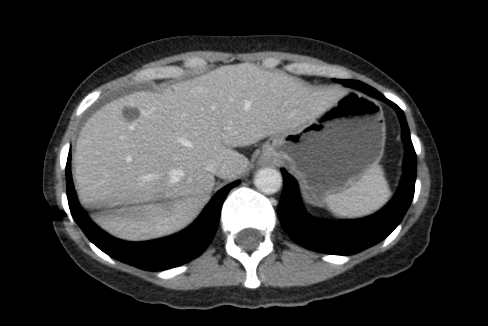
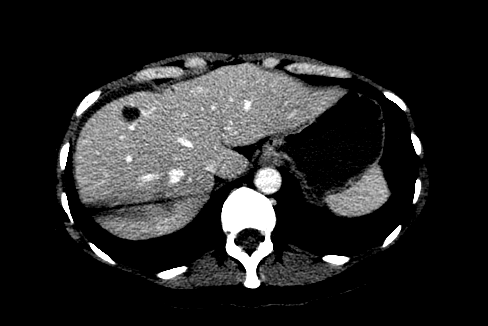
Portal venous CT of the liver, transverse slice through the superior part of the liver, soft-tissue window, then liver window.
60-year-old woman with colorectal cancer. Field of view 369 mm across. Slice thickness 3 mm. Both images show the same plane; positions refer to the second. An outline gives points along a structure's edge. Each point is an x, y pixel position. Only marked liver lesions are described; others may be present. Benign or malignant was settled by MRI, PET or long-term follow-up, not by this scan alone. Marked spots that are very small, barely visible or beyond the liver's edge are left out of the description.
FINDINGS: This slice shows at least two marked liver lesions. (1) 18 x 12 mm ovoid hypoattenuating lesion in the right hepatic lobe, posteriorly, outline 158,194 164,194 167,197 175,197 178,199 174,204 173,208 167,211 160,208 154,202. (2) 15 x 14 mm round hypoattenuating lesion in the right liver lobe, anteriorly, outline 124,106 131,106 138,109 139,117 133,123 128,123 123,120 121,116 121,110. Lesion 1 has about 40 HU lower attenuation than the adjacent liver (50 versus 90 HU).
Conclusion: Multiple liver lesions in the right lobe, up to 18 mm here.
Result of further work-up: Lesion 1 was malignant; lesion 2 was benign.